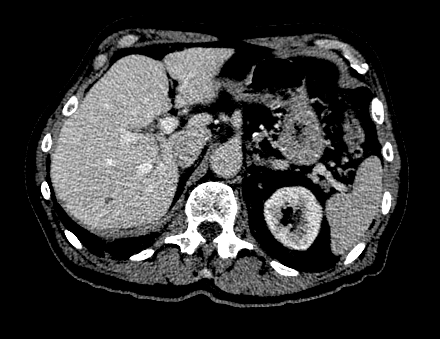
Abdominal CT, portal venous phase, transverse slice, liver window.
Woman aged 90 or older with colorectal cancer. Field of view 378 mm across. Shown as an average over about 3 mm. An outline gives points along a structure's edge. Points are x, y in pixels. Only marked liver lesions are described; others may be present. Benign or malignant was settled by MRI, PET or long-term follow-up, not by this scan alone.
There is a hypoattenuating focal lesion in the right hepatic lobe, measuring about 8 x 6 mm. It is under 1 cm, too small to characterize on CT. Its edge follows 108,196 111,197 111,201 106,204 104,199. MRI, PET or follow-up imaging showed it to be benign.